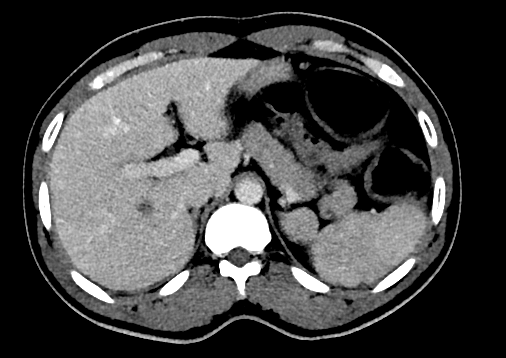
Liver CT with intravenous contrast, portal venous phase, three planes through one lesion, narrow liver window (level 80, width 180 HU).
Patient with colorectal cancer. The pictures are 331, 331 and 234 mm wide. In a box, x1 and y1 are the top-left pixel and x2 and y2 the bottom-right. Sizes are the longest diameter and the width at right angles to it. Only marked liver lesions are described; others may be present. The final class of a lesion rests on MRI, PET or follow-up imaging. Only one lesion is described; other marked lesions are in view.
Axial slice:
There is a hypoattenuating lesion in the right lobe, measuring about 13 by 12 mm. Its attenuation is about 65 HU; the background liver is about 105 HU. Position: x1=136 y1=197 x2=155 y2=217.
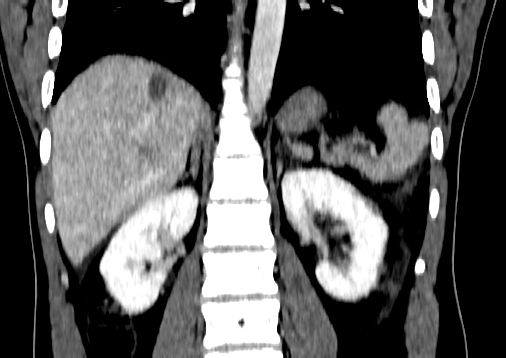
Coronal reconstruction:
12 by 11 mm. Position: x1=138 y1=144 x2=154 y2=158.
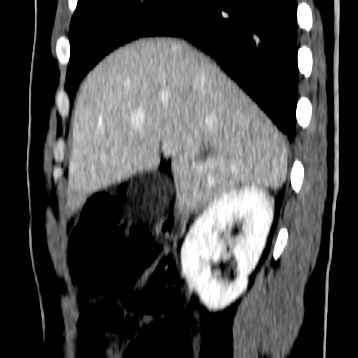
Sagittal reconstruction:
15 by 12 mm. It lies within x1=197 y1=141 x2=217 y2=161.
Summary: Over all its slices, the lesion spans 13 mm transverse, 14 mm anteroposterior and 14 mm craniocaudal, volume about 1.1 mL.
Outcome: It was classed as benign on MRI, PET or follow-up.